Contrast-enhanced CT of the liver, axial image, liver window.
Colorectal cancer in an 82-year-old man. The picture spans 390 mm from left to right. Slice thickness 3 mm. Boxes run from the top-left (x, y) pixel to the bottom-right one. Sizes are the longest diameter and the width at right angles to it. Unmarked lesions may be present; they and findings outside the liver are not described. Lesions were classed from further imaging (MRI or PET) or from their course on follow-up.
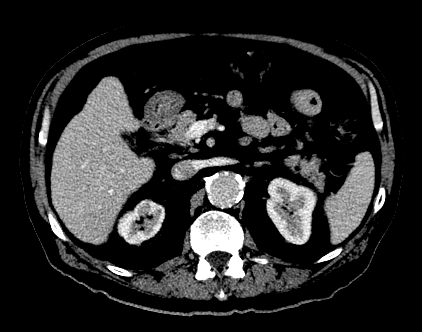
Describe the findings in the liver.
No focal lesion was marked in the liver shown. Liver attenuation is about 90 HU.